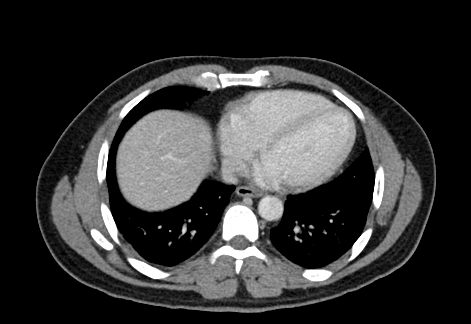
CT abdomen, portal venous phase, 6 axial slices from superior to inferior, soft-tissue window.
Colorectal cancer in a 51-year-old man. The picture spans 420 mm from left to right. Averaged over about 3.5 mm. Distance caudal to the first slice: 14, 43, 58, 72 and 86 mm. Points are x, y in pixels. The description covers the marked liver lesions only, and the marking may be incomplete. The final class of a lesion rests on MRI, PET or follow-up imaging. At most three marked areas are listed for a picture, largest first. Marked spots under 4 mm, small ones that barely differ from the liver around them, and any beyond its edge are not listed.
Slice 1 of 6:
No liver lesion is outlined on this slice.
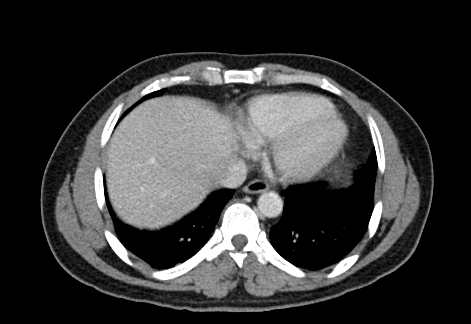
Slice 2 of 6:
No focal lesion was marked in the liver shown.
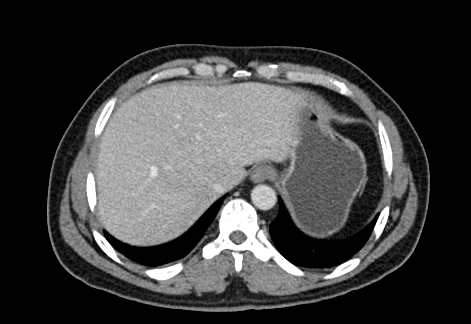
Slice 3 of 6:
No liver lesion was outlined on this slice.
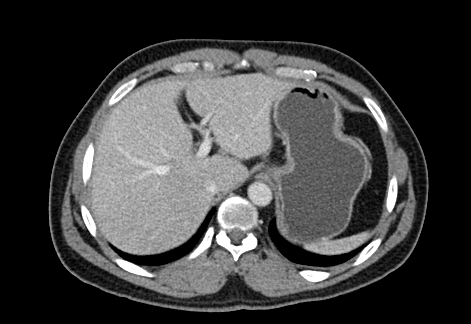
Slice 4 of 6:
No liver lesion is outlined on this slice.
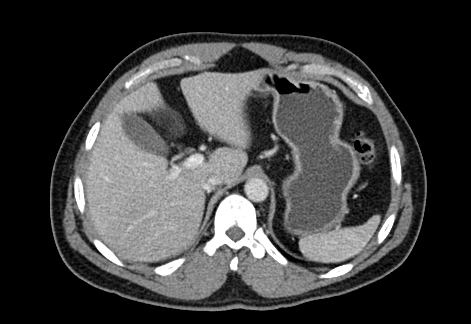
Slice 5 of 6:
No focal lesion was marked in the liver shown.
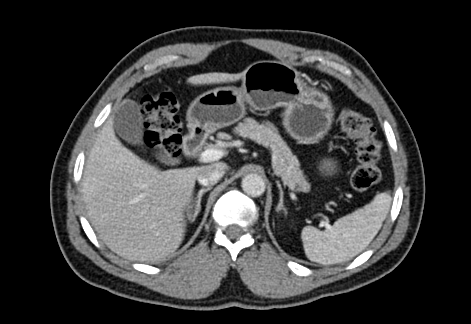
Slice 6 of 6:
No focal liver lesion is marked on this slice.
Summary: No liver lesion was marked on any slice.